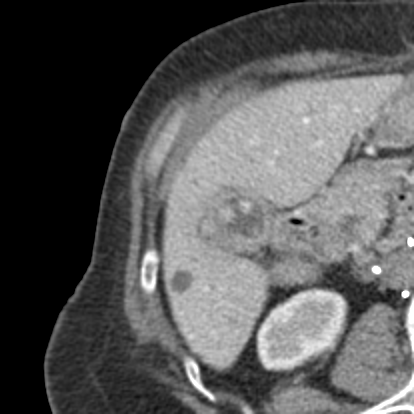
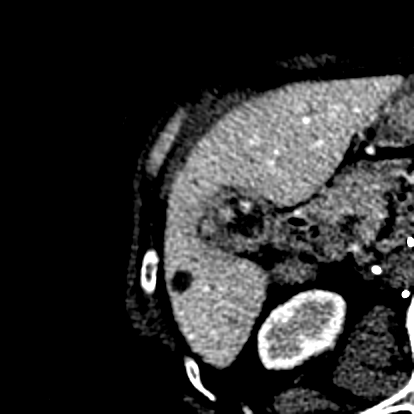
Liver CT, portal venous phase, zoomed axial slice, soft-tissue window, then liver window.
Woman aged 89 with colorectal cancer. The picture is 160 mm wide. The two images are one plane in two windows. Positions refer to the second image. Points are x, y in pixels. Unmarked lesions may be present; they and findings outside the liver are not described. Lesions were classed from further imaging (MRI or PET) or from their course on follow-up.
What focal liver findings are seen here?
Hypoattenuating lesion in the right lobe, inferiorly, subcapsular, about 1.0 x 0.8 cm.
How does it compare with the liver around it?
It has about 95 HU lower attenuation than the background liver (20 versus 115 HU). It is well circumscribed.
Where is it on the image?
Position: (181, 280).
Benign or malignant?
It was classed as benign on MRI, PET or follow-up.